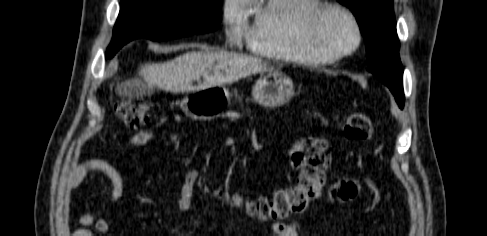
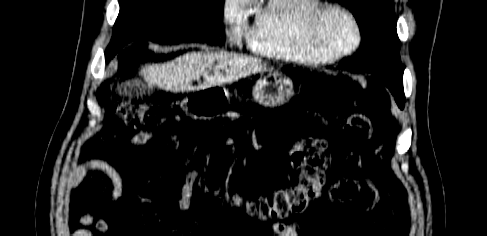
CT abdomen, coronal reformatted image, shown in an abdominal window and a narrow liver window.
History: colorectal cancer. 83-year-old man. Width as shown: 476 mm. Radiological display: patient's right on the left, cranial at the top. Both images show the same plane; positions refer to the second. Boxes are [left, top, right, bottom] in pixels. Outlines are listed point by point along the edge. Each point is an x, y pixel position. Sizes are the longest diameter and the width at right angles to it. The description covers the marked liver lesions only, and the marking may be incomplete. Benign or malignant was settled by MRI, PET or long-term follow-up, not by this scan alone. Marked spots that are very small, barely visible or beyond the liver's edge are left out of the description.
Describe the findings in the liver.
This plane shows at least four marked areas in the liver. Some of them are parts of one outlined lesion. (1) Markedly hypoattenuating focal lesion, 21 by 7 mm, in the left lobe, subcapsular, with the plane passing through its anterior margin, outline 260,61 265,61 266,64 271,63 272,66 279,66 277,66 276,69 267,69 266,67 262,67 261,65 258,64 260,63. (2) Hypoattenuating lesion, 8 mm, in the liver, with the plane passing through its posterior margin, within [212, 59, 218, 65]. (3) 10 by 7 mm hypoattenuating lesion in the liver, with the plane passing through its posterior margin, within [206, 67, 213, 75]. (4) 10 by 5 mm hypoattenuating lesion in the liver, with the plane passing through its posterior margin, within [219, 68, 225, 75].
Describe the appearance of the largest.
Area 1's attenuation is about 15 HU; the adjacent liver is about 70 HU.
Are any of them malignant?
All of them were benign.